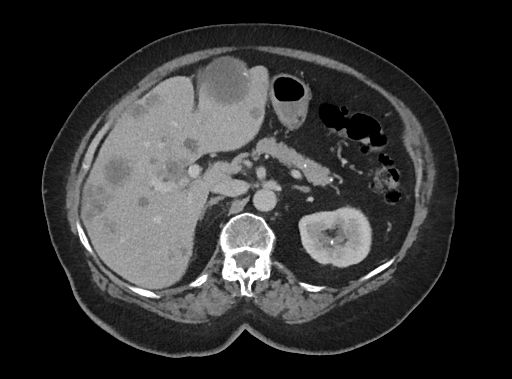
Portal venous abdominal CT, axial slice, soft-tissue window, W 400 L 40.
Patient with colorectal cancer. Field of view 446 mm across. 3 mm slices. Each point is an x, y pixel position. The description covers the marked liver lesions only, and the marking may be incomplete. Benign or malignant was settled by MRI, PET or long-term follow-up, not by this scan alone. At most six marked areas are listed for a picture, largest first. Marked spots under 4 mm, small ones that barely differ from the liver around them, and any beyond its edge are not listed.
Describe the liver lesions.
This slice shows at least 11 marked areas in the liver. Some of them join outside this slice. (1) Rounded heterogeneous lesion, 46 x 41 mm, in the left liver lobe, subcapsular, at (227, 81). (2) 28 x 26 mm hypoattenuating lesion in the right liver lobe, about 35 HU, at (117, 171). (3) Hypoattenuating focal lesion, 29 x 25 mm, about 45 HU, in the right hepatic lobe, at (97, 198). (4) 30 x 12 mm hypoattenuating lesion mainly in the right lobe, about 45 HU, at (138, 110). (5) 22 x 16 mm hypoattenuating lesion in the liver, about 40 HU, at (172, 169). (6) 15 x 11 mm oval hypoattenuating lesion in the liver, about 25 HU, at (191, 145).
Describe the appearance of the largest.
Area 1's attenuation varies from about 15 to 40 HU, relative to about 85 HU in the background liver.
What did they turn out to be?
Malignant: areas 1, 2, 3 and 4. Benign: areas 5 and 6.